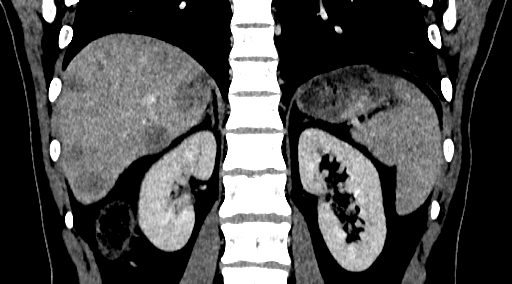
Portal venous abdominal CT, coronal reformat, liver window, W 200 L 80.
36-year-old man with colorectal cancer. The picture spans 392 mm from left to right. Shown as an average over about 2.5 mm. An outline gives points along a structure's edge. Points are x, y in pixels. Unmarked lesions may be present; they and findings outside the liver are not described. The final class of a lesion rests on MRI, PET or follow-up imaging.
Findings: Six marked areas are seen in the liver on this plane. Some of them are parts of one outlined lesion. (1) 3.4 x 2.5 cm heterogeneous lesion mostly in the right hepatic lobe, subcapsular, outline 200,72 204,72 205,74 209,75 210,85 207,91 206,101 200,106 191,106 190,109 184,110 182,109 176,98 176,94 178,93 178,86 183,80 190,80 193,75 199,74. (2) 2.4 x 1.9 cm mildly hypoattenuating lesion in the right hepatic lobe, outline 83,168 95,169 96,172 99,172 103,177 105,177 105,187 99,192 87,192 86,190 78,189 76,176 80,169. (3) 2.0 x 2.0 cm round hypoattenuating lesion in the right liver lobe, outline 153,122 155,125 161,125 167,130 167,142 163,145 160,145 159,148 147,148 147,146 143,142 143,130 147,125 152,125. (4) Round mildly hypoattenuating focal lesion, 1.5 x 1.4 cm, in the right hepatic lobe, outline 73,143 82,144 84,153 83,156 79,159 69,160 66,157 68,144. (5) Ovoid hypoattenuating lesion, 1.3 x 0.9 cm, in the right liver lobe, outline 70,78 76,78 77,80 83,82 83,87 79,88 78,90 77,88 68,87 67,83. (6) Hypoattenuating lesion, 0.5 x 0.3 cm, in the right lobe, outline 98,63 101,63 102,66 98,66. Area 6 is under 1 cm, too small to characterize on CT. Area 1's attenuation varies from about 40 to 65 HU, relative to about 85 HU in the background liver.
Summary: Multiple liver lesions, up to 3.4 cm here.
Result of further work-up: All of them were malignant.